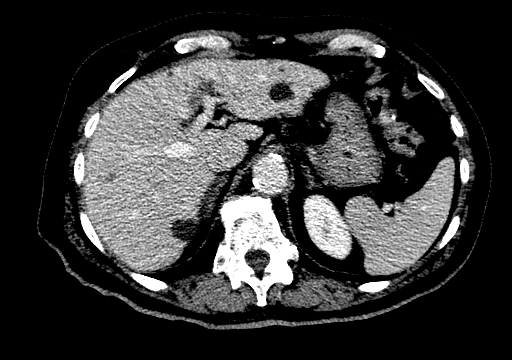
Portal venous liver CT, three planes through one lesion, liver window.
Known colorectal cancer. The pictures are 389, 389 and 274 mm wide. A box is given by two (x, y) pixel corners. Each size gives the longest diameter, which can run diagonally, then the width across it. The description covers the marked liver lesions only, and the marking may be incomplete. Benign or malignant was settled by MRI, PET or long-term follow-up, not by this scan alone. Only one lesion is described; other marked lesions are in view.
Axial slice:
This slice shows a markedly hypoattenuating focal lesion of about 2.0 x 1.6 cm in the left lobe. It measures about 5 HU relative to about 90 HU in the background liver. It is well defined. Location on the image: (269, 82)-(294, 102).
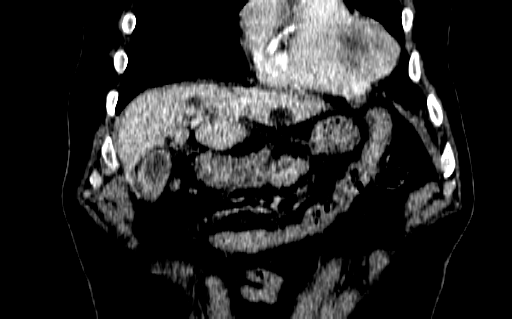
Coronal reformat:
1.8 x 1.6 cm. Position: (270, 105)-(292, 125).
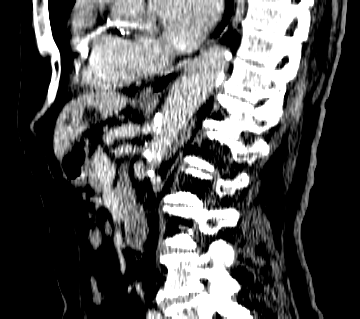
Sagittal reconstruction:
1.6 x 1.5 cm. It lies within (83, 105)-(102, 125).
Summary: Across all its slices, the lesion extends 2.0 cm transverse, 1.7 cm anteroposterior and 1.6 cm craniocaudal, with a volume of about 2.3 mL.
Outcome: Benign lesion.